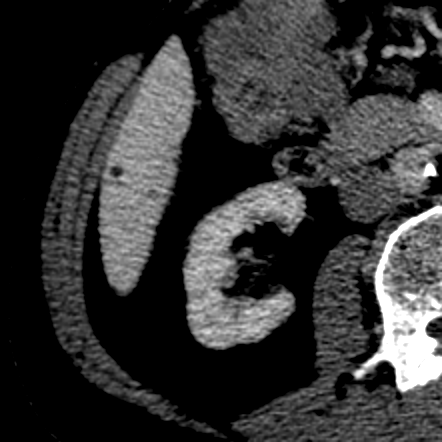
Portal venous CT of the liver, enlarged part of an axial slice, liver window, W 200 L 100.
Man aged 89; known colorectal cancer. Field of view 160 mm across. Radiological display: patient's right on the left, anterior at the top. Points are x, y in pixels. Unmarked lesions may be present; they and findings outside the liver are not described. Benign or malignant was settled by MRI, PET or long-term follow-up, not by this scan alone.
{"findings": "Hypoattenuating lesion in the right hepatic lobe, inferiorly, about 7 mm.", "appearance": "It is under 1 cm, too small to characterize on CT.", "position": "(117, 173).", "impression": "Hypoattenuating lesion in the right hepatic lobe, up to 7 mm here.", "outcome": "It was classed as benign on MRI, PET or follow-up."}